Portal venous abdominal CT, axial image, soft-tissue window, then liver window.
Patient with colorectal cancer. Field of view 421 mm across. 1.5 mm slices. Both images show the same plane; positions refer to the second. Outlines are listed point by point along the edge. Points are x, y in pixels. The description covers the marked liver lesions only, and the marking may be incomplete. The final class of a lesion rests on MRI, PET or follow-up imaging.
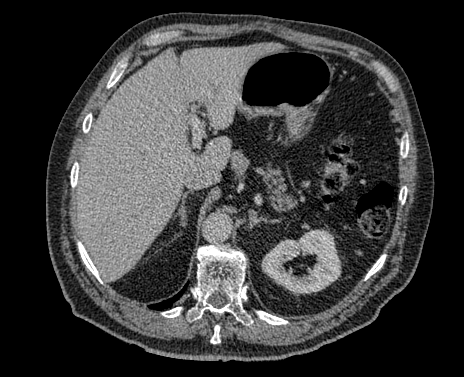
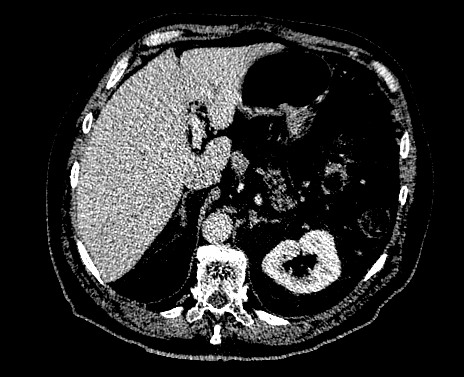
- Findings: No focal liver lesion is marked on this slice.